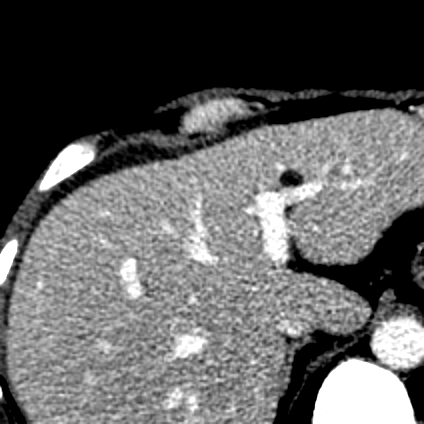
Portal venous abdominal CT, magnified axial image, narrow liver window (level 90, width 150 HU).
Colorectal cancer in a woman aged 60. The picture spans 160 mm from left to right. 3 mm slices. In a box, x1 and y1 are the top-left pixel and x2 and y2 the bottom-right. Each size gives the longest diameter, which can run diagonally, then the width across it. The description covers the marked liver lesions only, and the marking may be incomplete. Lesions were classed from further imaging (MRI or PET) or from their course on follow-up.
{"findings": "This slice shows a hypoattenuating focal lesion of about 10 by 8 mm in the liver.", "position": "It lies within x1=280 y1=170 x2=305 y2=189.", "impression": "Hypoattenuating focal lesion in the liver, up to 10 mm here.", "outcome": "It proved benign."}